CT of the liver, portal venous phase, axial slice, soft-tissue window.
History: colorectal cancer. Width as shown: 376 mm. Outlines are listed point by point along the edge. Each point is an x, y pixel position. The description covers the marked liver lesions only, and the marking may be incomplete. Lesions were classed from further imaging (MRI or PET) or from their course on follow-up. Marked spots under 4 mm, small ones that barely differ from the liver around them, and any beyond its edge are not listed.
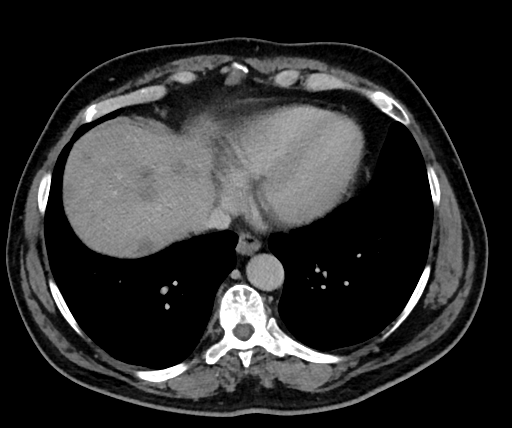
Description: This slice shows at least three marked liver lesions. (1) 27 by 17 mm hypoattenuating lesion in the liver, outline 145,166 151,166 157,171 157,177 153,184 157,186 158,197 153,201 144,200 140,195 142,182 139,180 137,173. (2) Round hypoattenuating lesion, 13 by 12 mm, about 45 HU, in the right liver lobe, subcapsular, outline 144,236 150,237 153,243 153,249 146,253 142,252 138,248 138,242. (3) Hypoattenuating lesion, 12 by 10 mm, about 55 HU, in the liver, outline 178,159 183,160 185,166 182,173 175,174 172,170 172,165. Lesion 1 measures about 55 HU relative to about 80 HU in the background liver.
IMPRESSION: Multiple liver lesions, up to 27 mm here. All are hypoattenuating to the liver.
Outcome: All of them were classed as malignant on MRI, PET or follow-up.